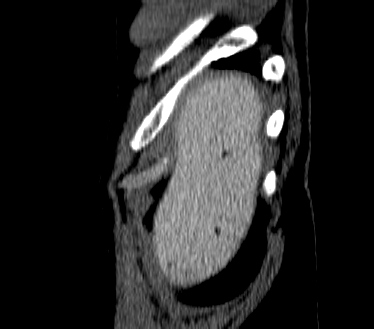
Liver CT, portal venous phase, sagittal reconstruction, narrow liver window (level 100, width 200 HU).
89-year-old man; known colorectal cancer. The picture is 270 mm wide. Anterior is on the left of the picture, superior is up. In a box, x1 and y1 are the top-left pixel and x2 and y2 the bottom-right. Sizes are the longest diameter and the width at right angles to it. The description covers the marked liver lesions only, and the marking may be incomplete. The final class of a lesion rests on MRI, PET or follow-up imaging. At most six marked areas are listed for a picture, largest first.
FINDINGS: Three focal liver lesions are marked on this plane. (1) 9 by 6 mm hypoattenuating focal lesion in the right liver lobe, within x1=222 y1=149 x2=231 y2=157. (2) 6 by 4 mm hypoattenuating lesion in the right liver lobe, in its inferior part, within x1=215 y1=224 x2=220 y2=231. (3) 6 by 4 mm hypoattenuating lesion in the right hepatic lobe, in its inferior part, within x1=167 y1=260 x2=172 y2=267. They are too small to characterize.
IMPRESSION: Multiple liver lesions in the right lobe, up to 9 mm here. All are hypoattenuating to the liver.
Outcome: On further imaging or long-term follow-up, all of them proved benign.